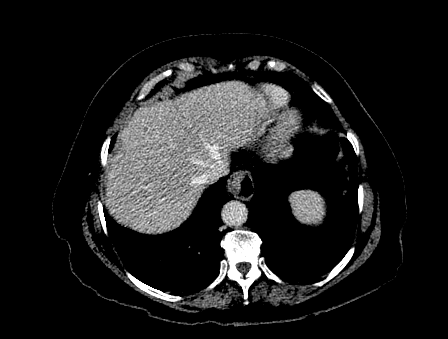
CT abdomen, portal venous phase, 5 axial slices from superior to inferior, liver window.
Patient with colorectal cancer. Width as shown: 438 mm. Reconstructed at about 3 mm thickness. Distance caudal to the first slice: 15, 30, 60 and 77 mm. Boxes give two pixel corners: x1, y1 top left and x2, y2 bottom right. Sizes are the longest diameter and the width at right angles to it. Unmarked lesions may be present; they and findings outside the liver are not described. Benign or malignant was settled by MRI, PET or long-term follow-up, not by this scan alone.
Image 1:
No liver lesion was outlined on this slice. Liver attenuation is about 85 HU.
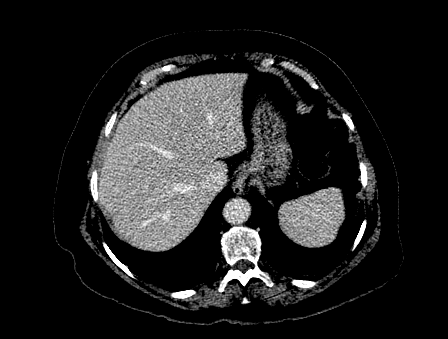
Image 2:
No liver lesion was outlined on this slice. Liver attenuation is about 90 HU.
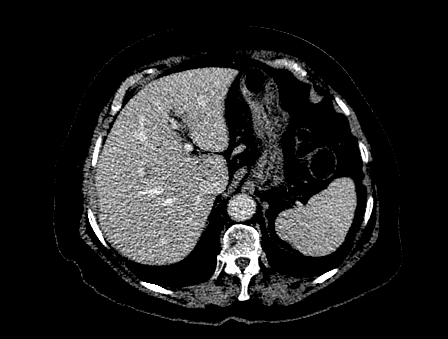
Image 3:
No liver lesion is outlined on this slice. The liver measures about 85 HU.
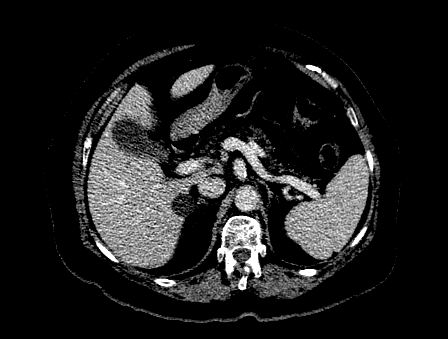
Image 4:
This slice shows a markedly hypoattenuating lesion of about 27 by 22 mm in the right hepatic lobe, subcapsular. It has about 80 HU lower attenuation than the background liver (0 versus 80 HU). It is well defined. It lies within x1=171 y1=194 x2=194 y2=217.
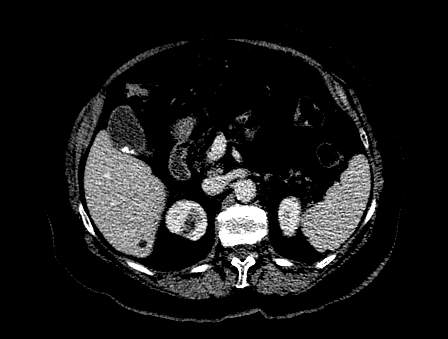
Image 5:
A hypoattenuating focal lesion is seen in the right lobe, inferiorly, posteriorly; it measures about 13 by 10 mm on this slice. Its attenuation is about 5 HU; the background liver is about 85 HU. Its margin is well defined. Its bounding box is x1=135 y1=239 x2=148 y2=249.
IMPRESSION: The scan shows two marked liver lesions in the right lobe. Over all its slices, the larger spans 25 mm transverse, 25 mm anteroposterior and 22 mm craniocaudal, volume about 5.2 mL.
Outcome: Both proved benign.